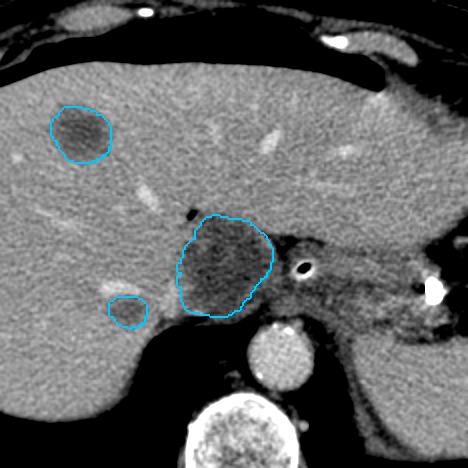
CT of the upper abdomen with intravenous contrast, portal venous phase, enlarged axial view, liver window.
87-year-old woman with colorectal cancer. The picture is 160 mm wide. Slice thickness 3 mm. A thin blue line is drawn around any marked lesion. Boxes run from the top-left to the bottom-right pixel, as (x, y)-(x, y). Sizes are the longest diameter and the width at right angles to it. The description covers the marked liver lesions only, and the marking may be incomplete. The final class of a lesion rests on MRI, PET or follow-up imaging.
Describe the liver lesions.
Three focal liver lesions are marked on this slice.
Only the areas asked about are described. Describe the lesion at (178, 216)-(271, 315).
Hypoattenuating lesion in the liver, about 3.7 x 3.1 cm. Its attenuation is about 30 HU; the background liver is about 90 HU. It was classed as malignant.
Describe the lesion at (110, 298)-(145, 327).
Hypoattenuating lesion in the liver, about 1.3 x 1.0 cm. It measures about 55 HU relative to about 95 HU in the background liver. It was classed as malignant.
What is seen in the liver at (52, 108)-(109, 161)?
Hypoattenuating lesion in the liver, about 2.1 x 1.8 cm. It measures about 50 HU relative to about 100 HU in the background liver. It proved to be malignant.